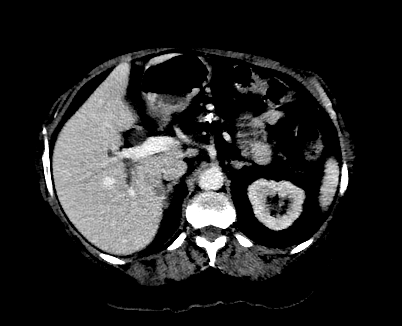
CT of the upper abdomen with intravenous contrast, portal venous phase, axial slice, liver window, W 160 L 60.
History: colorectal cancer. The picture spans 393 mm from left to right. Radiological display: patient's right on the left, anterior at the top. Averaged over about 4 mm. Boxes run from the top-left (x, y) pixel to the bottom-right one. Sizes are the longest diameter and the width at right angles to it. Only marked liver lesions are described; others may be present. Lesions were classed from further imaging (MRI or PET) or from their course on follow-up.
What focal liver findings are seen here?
This slice shows a round hypoattenuating lesion of about 1.1 x 0.9 cm in the liver. This slice passes through the inferior margin of the lesion.
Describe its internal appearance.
It measures about 50 HU relative to about 80 HU in the background liver.
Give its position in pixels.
It lies within (155, 186) to (165, 195).
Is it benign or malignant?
MRI, PET or follow-up imaging showed it to be benign.